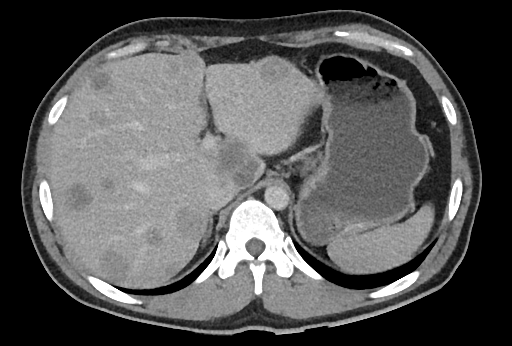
Portal venous abdominal CT, axial slice, soft-tissue window.
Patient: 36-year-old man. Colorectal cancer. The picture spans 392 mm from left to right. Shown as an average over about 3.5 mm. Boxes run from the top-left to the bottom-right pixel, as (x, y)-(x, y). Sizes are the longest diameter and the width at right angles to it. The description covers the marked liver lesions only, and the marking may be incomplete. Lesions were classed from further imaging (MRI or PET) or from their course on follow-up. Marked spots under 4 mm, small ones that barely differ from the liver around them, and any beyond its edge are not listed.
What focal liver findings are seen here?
At least 11 marked areas are seen in the liver on this slice.
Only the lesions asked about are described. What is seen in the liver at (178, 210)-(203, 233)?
Hypoattenuating lesion in the liver, about 2.2 x 1.7 cm. Its attenuation is about 65 HU; the background liver is about 90 HU. It proved to be malignant.
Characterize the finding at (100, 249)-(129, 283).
Hypoattenuating lesion in the right lobe, posteriorly, about 2.8 x 2.3 cm. It has about 25 HU lower attenuation than the background liver (60 versus 85 HU). It proved to be malignant.
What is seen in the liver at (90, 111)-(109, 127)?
Ovoid hypoattenuating lesion in the right liver lobe, about 1.7 x 1.1 cm. It has about 25 HU lower attenuation than the background liver (65 versus 90 HU). It proved to be malignant.